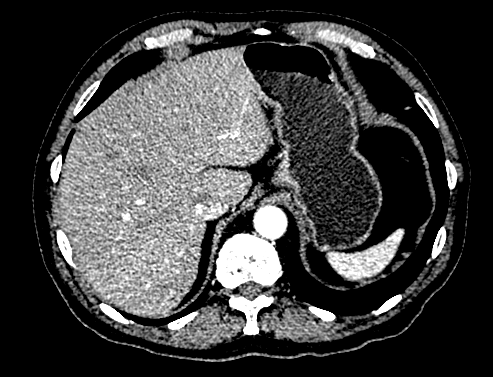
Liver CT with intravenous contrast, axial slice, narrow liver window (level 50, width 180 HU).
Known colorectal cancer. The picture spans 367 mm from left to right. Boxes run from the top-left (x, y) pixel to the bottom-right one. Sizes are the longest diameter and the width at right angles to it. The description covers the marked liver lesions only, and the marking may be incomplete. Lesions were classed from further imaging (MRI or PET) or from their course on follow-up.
Findings: No liver lesion is outlined on this slice. The liver measures about 75 HU.